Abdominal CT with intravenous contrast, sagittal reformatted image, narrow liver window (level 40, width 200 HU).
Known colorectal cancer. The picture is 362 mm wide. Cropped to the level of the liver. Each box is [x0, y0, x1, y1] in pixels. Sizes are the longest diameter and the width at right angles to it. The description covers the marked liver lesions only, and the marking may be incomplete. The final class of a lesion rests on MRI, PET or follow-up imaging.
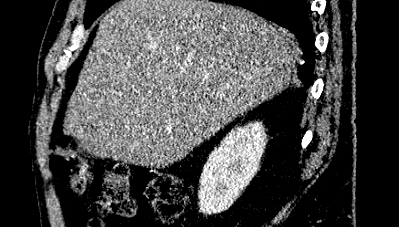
{"findings": "No liver lesion was outlined on this plane."}